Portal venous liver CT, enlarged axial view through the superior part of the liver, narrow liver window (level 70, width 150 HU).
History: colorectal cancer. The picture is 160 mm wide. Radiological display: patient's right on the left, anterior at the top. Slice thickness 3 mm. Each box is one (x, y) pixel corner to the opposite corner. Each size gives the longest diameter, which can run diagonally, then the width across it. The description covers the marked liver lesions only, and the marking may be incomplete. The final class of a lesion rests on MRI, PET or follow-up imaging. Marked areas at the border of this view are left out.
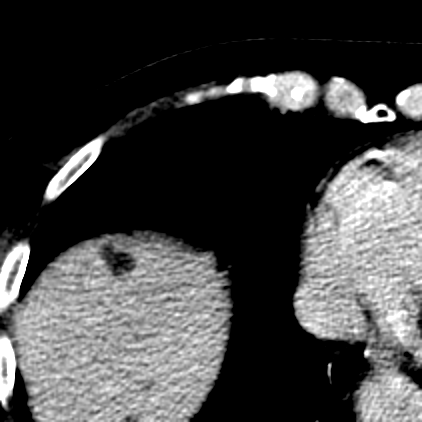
Liver: This slice shows a markedly hypoattenuating lesion of about 16 x 11 mm in the right lobe, near the dome, subcapsular. Its attenuation is about 15 HU; the background liver is about 90 HU. It lies within (100, 236) to (133, 277).
Impression: Markedly hypoattenuating lesion in the right lobe, 16 mm on this slice.
Final class: Benign.